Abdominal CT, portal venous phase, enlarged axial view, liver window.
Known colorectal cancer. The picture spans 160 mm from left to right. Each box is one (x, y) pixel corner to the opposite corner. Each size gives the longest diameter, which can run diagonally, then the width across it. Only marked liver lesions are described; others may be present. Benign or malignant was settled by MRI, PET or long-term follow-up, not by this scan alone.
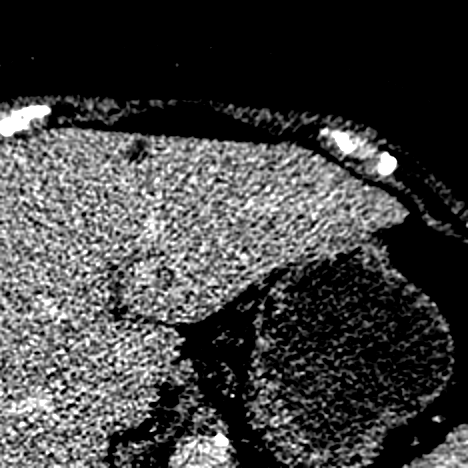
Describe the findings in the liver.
This slice shows a hypoattenuating lesion of about 9 x 7 mm in the left liver lobe, subcapsular.
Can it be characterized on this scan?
It is too small to characterize.
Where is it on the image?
It lies within (126, 136) to (147, 163).
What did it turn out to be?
MRI, PET or follow-up imaging showed it to be benign.